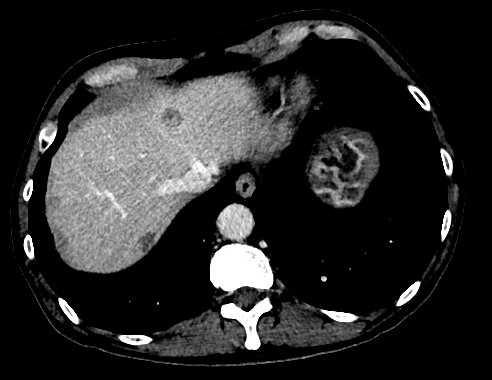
CT of the upper abdomen with intravenous contrast, portal venous phase, axial slice, liver window.
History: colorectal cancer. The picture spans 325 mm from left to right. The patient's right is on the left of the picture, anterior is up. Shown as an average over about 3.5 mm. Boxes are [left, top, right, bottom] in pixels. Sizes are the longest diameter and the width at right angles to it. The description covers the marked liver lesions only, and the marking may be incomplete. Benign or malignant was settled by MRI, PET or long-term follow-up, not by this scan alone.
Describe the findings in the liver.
Three focal liver lesions are marked on this slice.
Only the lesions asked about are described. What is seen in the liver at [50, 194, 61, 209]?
Ovoid mildly hypoattenuating lesion in the right liver lobe, about 11 by 8 mm. Its attenuation is about 80 HU; the background liver is about 95 HU. It proved malignant.
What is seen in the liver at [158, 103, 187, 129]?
Rounded hypoattenuating focal lesion in the liver, about 19 by 16 mm. It measures about 85 HU relative to about 105 HU in the background liver. It proved to be malignant.
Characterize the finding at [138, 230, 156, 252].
Ovoid hypoattenuating lesion in the right liver lobe, subcapsular, about 16 by 12 mm. It has about 45 HU lower attenuation than the adjacent liver (50 versus 95 HU). It proved malignant.